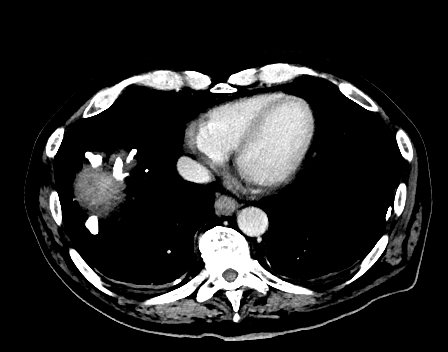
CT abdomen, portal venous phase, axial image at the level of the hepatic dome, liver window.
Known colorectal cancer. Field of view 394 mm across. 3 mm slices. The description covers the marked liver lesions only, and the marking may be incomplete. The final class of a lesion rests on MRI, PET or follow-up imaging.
- Findings: There is a nearly isoattenuating focal lesion in the right liver lobe, near the dome, measuring about 20 by 17 mm. This is a slice through the superior margin of the lesion.
- Impression: Nearly isoattenuating focal lesion of 20 mm in the right liver lobe.
- Outcome: Malignant lesion.